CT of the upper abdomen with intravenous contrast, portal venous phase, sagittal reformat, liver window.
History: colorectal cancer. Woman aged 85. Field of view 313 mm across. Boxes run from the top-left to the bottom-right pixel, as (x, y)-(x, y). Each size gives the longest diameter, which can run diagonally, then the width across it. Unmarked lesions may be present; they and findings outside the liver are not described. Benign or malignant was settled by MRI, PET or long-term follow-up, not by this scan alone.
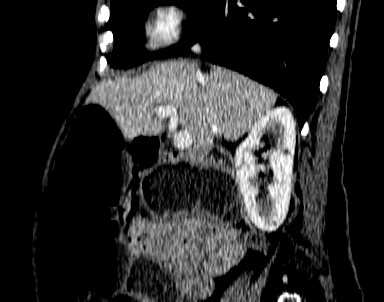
There is a markedly hypoattenuating focal lesion in the liver, near the hepatic dome, subcapsular, measuring about 1.1 x 0.9 cm. Its attenuation is about 0 HU; the background liver is about 90 HU. Location on the image: (198, 64)-(210, 73). It was classed as benign.